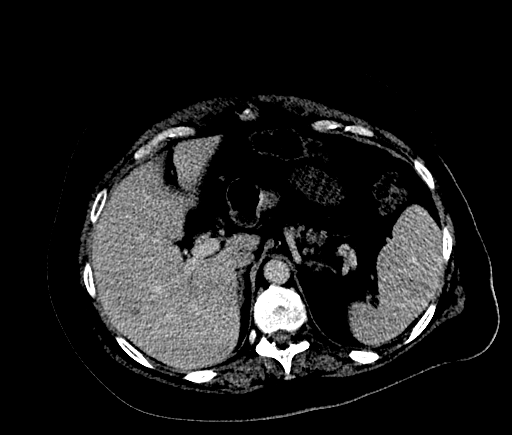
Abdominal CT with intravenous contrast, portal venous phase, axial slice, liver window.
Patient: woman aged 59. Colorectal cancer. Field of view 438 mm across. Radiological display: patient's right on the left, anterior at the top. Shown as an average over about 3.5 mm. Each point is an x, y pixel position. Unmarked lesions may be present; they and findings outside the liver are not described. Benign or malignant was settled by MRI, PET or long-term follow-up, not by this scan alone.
A hypoattenuating lesion is seen in the liver, subcapsular; it measures about 14 by 11 mm on this slice. It has about 25 HU lower attenuation than the adjacent liver (45 versus 70 HU). It lies at (161, 160). It proved malignant.